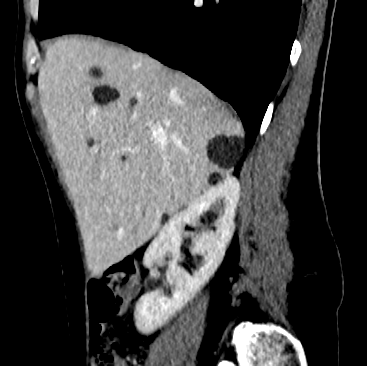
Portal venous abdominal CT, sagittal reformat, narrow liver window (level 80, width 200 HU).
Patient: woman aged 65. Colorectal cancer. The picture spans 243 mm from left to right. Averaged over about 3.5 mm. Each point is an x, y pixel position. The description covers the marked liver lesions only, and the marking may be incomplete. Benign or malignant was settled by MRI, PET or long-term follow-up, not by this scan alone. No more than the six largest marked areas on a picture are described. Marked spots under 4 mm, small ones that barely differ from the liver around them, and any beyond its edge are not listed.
- Findings: At least eight marked areas are seen in the liver on this plane. Areas 2 and 3 join outside this plane. (1) 2.6 x 2.6 cm markedly hypoattenuating lesion in the right liver lobe, posteriorly, subcapsular, at (225, 150). (2) 1.7 x 1.4 cm round markedly hypoattenuating focal lesion in the liver, at (103, 94). (3) 0.9 cm hypoattenuating lesion in the liver, at (96, 70). (4) 0.8 cm hypoattenuating lesion in the right hepatic lobe, posteriorly, at (213, 177). (5) Hypoattenuating focal lesion, 0.6 cm, in the liver, at (90, 141). (6) 0.7 x 0.4 cm hypoattenuating lesion in the right hepatic lobe, with the plane passing through its left margin, at (134, 100). Areas 5 and 6 are under 1 cm, too small to characterize on CT.
- Appearance: Area 1 has about 95 HU lower attenuation than the background liver (10 versus 105 HU). It is well defined.
- Impression: Multiple liver lesions, up to 2.6 cm here. All are hypoattenuating to the liver.
- Outcome: All of them were benign.